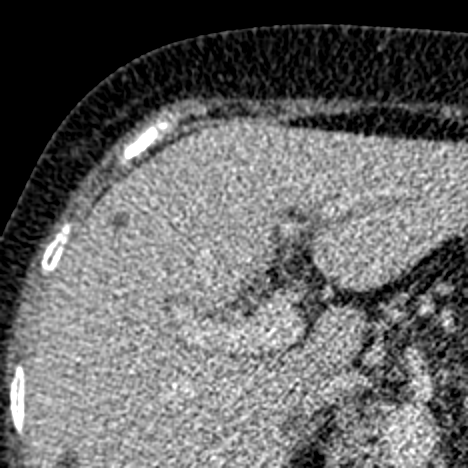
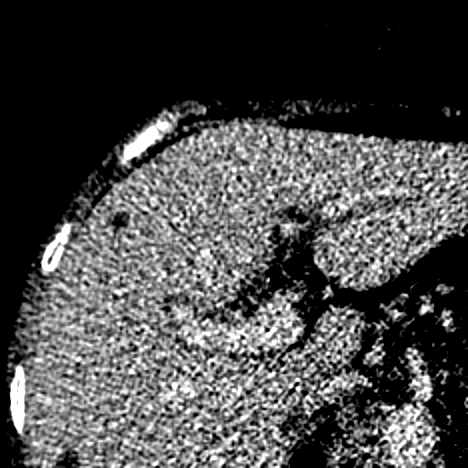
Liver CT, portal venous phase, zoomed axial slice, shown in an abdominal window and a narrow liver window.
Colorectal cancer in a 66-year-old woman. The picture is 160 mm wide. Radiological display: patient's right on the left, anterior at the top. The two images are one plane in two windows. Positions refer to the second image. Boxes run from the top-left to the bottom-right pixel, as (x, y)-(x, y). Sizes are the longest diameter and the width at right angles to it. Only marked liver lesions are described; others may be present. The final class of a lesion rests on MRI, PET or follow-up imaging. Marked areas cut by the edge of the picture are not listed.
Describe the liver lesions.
A hypoattenuating lesion is seen in the right liver lobe, anteriorly; it measures about 9 mm on this slice.
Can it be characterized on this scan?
It is too small to characterize on this CT alone.
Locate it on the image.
Its bounding box is (108, 208)-(131, 231).
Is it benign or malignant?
On further imaging or long-term follow-up, it proved benign.